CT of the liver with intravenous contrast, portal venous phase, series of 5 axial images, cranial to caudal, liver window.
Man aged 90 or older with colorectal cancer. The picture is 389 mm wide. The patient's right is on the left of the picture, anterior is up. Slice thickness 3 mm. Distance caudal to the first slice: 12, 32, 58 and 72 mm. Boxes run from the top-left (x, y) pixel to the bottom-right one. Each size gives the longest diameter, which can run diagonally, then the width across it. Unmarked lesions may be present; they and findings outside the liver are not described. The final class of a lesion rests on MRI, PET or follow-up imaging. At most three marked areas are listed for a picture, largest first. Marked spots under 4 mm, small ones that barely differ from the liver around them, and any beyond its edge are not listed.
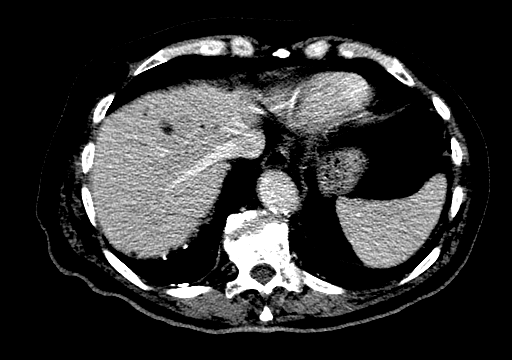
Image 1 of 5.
Four marked liver lesions are seen on this slice. (1) Markedly hypoattenuating focal lesion, 12 x 9 mm, in the right liver lobe, within (159, 124) to (174, 135). (2) 6 mm hypoattenuating lesion in the right lobe, posteriorly, subcapsular, within (130, 249) to (137, 257). (3) Hypoattenuating lesion, 5 mm, in the right hepatic lobe, anteriorly, within (142, 112) to (148, 116). Lesions 2 and 3 are too small to characterize. Lesion 1 has about 75 HU lower attenuation than the background liver (10 versus 85 HU). It is well defined.
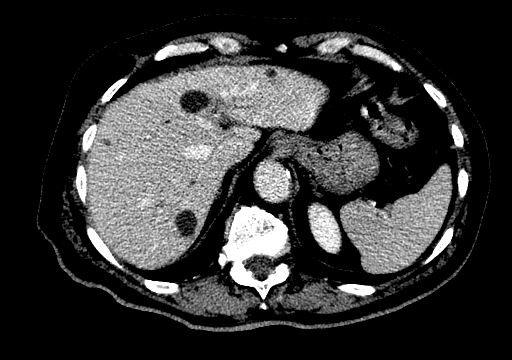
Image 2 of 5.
Six marked liver lesions are seen on this slice. (1) 25 x 19 mm ovoid markedly hypoattenuating lesion in the liver, within (179, 89) to (211, 113). (2) Markedly hypoattenuating lesion, 21 x 17 mm, in the right hepatic lobe, posteriorly, within (175, 210) to (197, 236). (3) 11 x 9 mm hypoattenuating lesion in the left liver lobe, within (263, 67) to (277, 78). Lesion 1's attenuation is about 5 HU; the background liver is about 90 HU. It is well circumscribed.
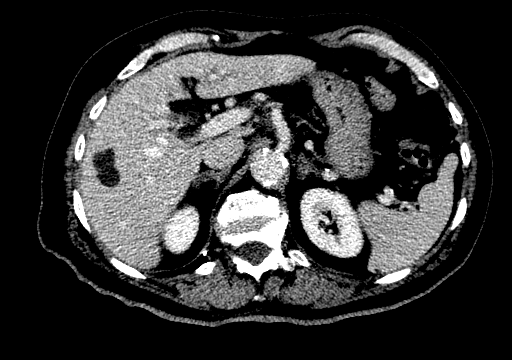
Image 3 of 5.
This slice shows a markedly hypoattenuating lesion of about 30 x 23 mm in the right hepatic lobe. It has about 85 HU lower attenuation than the background liver (10 versus 95 HU). It is well circumscribed. Its bounding box is (92, 149) to (119, 186).
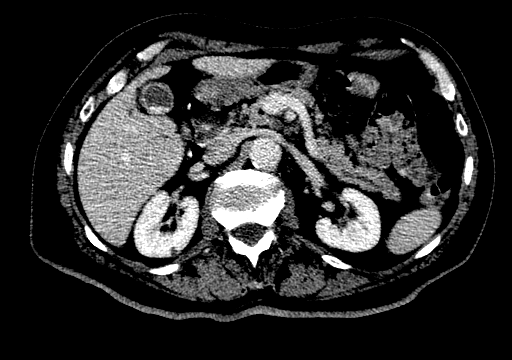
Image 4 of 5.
Hypoattenuating lesion in the right hepatic lobe, anteriorly, about 9 x 5 mm. It is under 1 cm, too small to characterize on CT. Location on the image: (127, 107) to (133, 117).
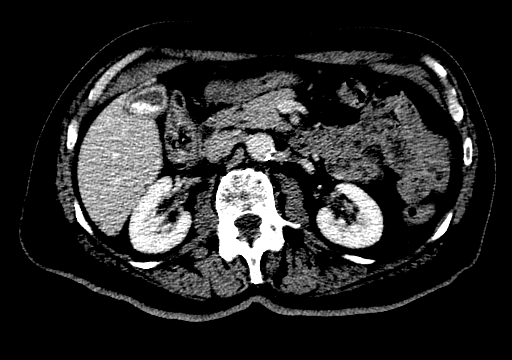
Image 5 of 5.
There is a hypoattenuating focal lesion in the right hepatic lobe, posteriorly, subcapsular, measuring about 8 x 5 mm. It is too small to characterize. Its bounding box is (95, 220) to (102, 228).
Impression: Disseminated liver lesions, more than 15 in both lobes. Over all its slices, the largest spans 22 mm transverse, 29 mm anteroposterior and 28 mm craniocaudal, volume about 7.3 mL.
Outcome: MRI, PET or follow-up imaging showed all of them to be benign.